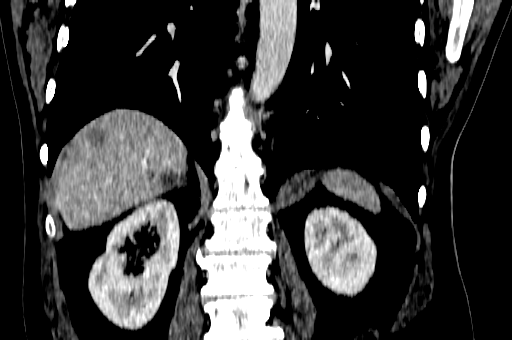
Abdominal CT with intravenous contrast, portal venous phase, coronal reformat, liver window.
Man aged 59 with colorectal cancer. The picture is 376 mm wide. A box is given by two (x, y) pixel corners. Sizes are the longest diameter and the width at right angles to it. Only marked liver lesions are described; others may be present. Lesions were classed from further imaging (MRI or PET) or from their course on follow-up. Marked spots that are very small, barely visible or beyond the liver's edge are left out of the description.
{"findings": "At least three marked areas are seen in the liver on this plane. Areas 1 and 3 join outside this plane. (1) Ovoid hypoattenuating focal lesion, 18 x 14 mm, in the right liver lobe, subcapsular, within (159, 169)-(177, 190). (2) 15 x 10 mm hypoattenuating focal lesion in the right liver lobe, about 55 HU, within (87, 131)-(106, 143). (3) 7 x 4 mm hypoattenuating lesion in the right hepatic lobe, within (147, 172)-(154, 176).", "appearance": "Area 1's attenuation is about 35 HU; the background liver is about 80 HU.", "impression": "Multiple liver lesions, up to 18 mm here. All are hypoattenuating to the liver.", "outcome": "MRI, PET or follow-up imaging showed all of them to be malignant."}